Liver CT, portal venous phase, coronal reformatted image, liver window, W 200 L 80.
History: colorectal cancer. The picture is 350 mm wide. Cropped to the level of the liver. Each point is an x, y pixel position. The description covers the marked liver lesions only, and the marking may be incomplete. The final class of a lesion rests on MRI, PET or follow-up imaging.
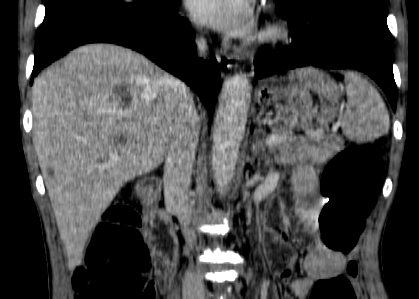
Three focal liver lesions are marked on this plane. (1) 22 x 16 mm hypoattenuating lesion in the right hepatic lobe, at (123, 92). (2) 12 x 8 mm ovoid hypoattenuating lesion in the right lobe, at (123, 138). (3) Hypoattenuating lesion, 7 x 4 mm, in the right lobe, with the plane passing through its anterior margin, at (51, 172). Lesion 1 measures about 50 HU relative to about 90 HU in the background liver. All of them proved to be malignant.